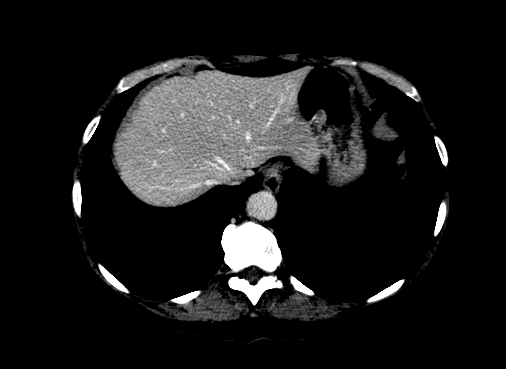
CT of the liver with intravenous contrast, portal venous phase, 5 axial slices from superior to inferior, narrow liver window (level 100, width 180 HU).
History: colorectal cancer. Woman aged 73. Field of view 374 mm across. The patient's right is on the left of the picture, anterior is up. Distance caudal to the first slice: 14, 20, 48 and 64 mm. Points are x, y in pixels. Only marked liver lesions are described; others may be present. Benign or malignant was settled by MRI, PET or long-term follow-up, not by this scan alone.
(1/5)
No liver lesion was outlined on this slice. The liver measures about 110 HU.
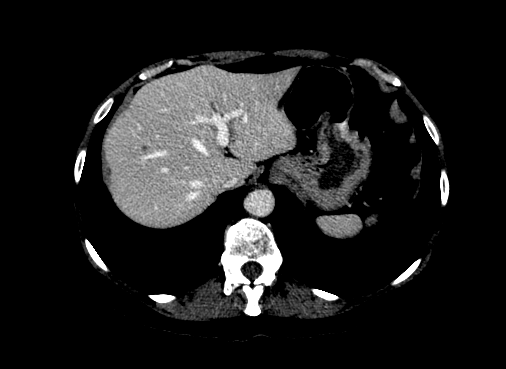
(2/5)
There is a hypoattenuating lesion in the right liver lobe, measuring about 0.6 cm. It is under 1 cm, too small to characterize on CT. Location on the image: (144, 147).
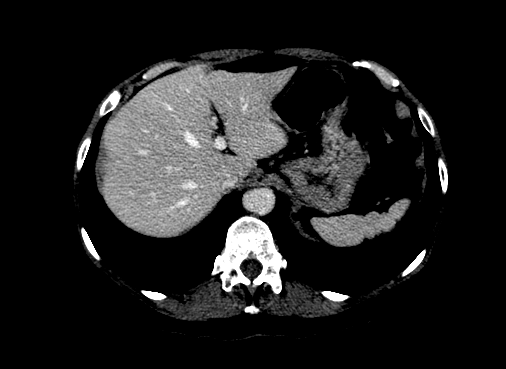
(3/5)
This slice shows a hypoattenuating focal lesion of about 0.8 cm in the left liver lobe. It is too small to characterize. It lies at (207, 69).
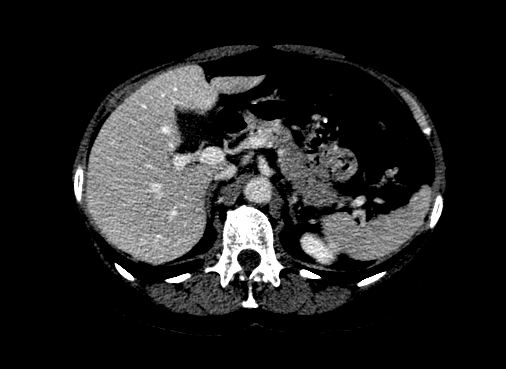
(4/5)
No liver lesion was outlined on this slice. The liver measures about 115 HU.
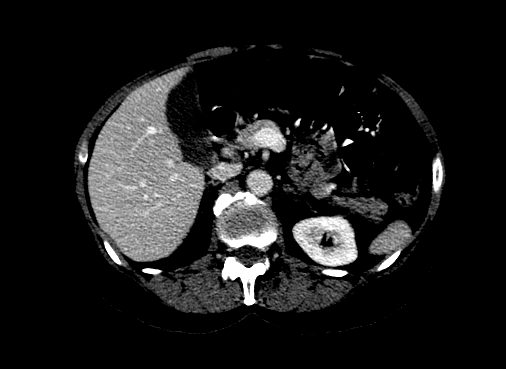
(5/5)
No focal lesion was marked in the liver shown. The liver measures about 120 HU.
Conclusion: Two liver lesions are marked in the scan, one in each lobe.
Outcome: On further imaging or long-term follow-up, both proved benign.